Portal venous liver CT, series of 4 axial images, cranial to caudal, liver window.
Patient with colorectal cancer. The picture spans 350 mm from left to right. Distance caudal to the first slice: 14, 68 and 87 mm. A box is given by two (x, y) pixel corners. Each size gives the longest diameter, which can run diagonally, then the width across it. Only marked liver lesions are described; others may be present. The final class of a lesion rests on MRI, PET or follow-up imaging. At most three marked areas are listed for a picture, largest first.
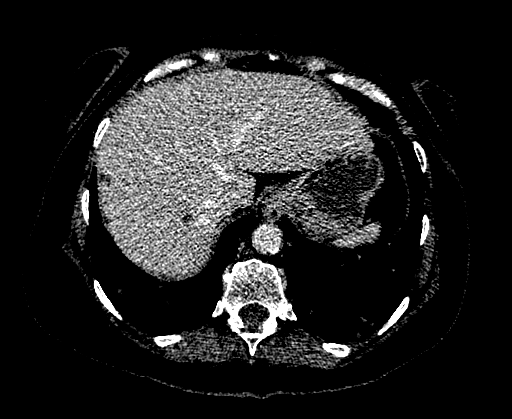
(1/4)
Two marked liver lesions are seen on this slice. (1) Hypoattenuating lesion, 11 x 7 mm, in the right lobe, subcapsular, within (100, 173)-(112, 185). (2) Hypoattenuating lesion, 9 x 7 mm, in the right hepatic lobe, with the slice passing through its inferior margin, within (183, 212)-(193, 223). Lesion 1's attenuation is about 45 HU; the background liver is about 100 HU.
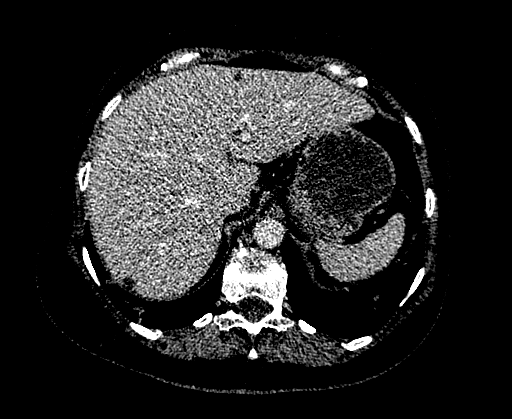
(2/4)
Two marked liver lesions are seen on this slice. (1) 10 x 8 mm hypoattenuating lesion in the right lobe, posteriorly, subcapsular, within (123, 276)-(134, 289). (2) 7 mm hypoattenuating lesion in the left lobe, within (233, 70)-(242, 80). Lesion 2 is too small to characterize on this CT alone.
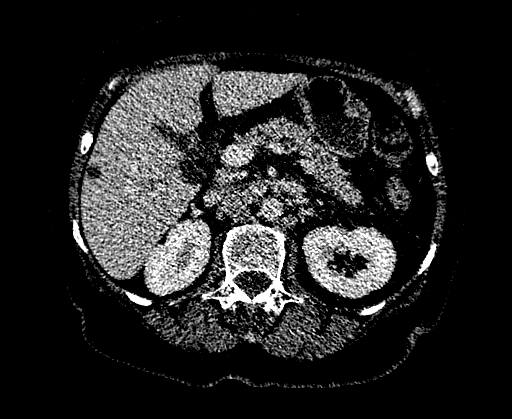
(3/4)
This slice shows two marked liver lesions. (1) Markedly hypoattenuating lesion, 16 x 13 mm, in the liver, subcapsular, within (183, 164)-(205, 183). (2) Markedly hypoattenuating lesion, 10 x 9 mm, in the right liver lobe, inferiorly, within (87, 165)-(101, 177). Lesion 1's attenuation is about 10 HU; the background liver is about 90 HU.
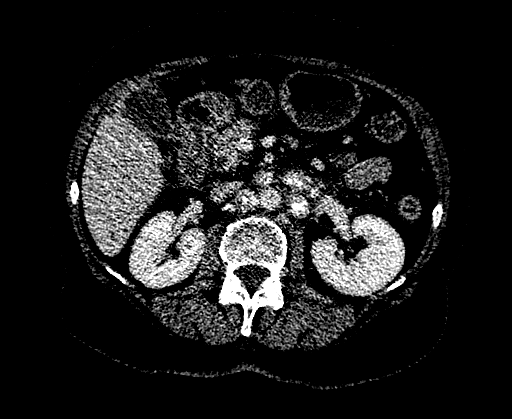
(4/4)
Hypoattenuating lesion in the right lobe, inferiorly, anteriorly, about 8 x 6 mm. It is too small to characterize. It lies within (107, 107)-(117, 117).
Impression: These slices show seven marked liver lesions in both lobes. Over all its slices, the largest by volume spans 18 mm transverse, 16 mm anteroposterior and 16 mm craniocaudal, volume about 1.8 mL.
Outcome: All of them were classed as benign on MRI, PET or follow-up.